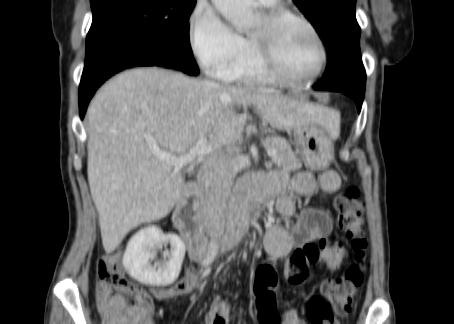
CT of the liver, portal venous phase, coronal reformat, soft-tissue window, W 350 L 50.
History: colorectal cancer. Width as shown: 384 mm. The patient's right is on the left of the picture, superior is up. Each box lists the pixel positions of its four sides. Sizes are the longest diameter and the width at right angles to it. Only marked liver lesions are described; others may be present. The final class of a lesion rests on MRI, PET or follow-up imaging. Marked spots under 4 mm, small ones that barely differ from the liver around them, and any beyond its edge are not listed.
Liver: No focal liver lesion is marked on this plane. Liver attenuation is about 100 HU.